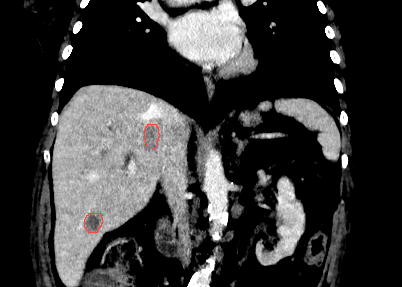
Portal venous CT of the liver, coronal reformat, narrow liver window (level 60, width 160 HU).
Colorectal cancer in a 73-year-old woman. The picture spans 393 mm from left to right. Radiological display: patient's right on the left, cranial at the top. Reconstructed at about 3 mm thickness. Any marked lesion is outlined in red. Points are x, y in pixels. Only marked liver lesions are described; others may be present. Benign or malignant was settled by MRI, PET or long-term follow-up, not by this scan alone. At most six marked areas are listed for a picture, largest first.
FINDINGS: Two marked liver lesions are seen on this plane. (1) Hypoattenuating lesion, 24 by 13 mm, in the liver, at (151, 133). (2) 19 by 16 mm hypoattenuating lesion in the right liver lobe, about 40 HU, at (93, 221). Lesion 1 measures about 65 HU relative to about 85 HU in the background liver.
Summary: Two liver lesions, the larger 24 mm on this plane.
Outcome: Both were classed as benign on MRI, PET or follow-up.